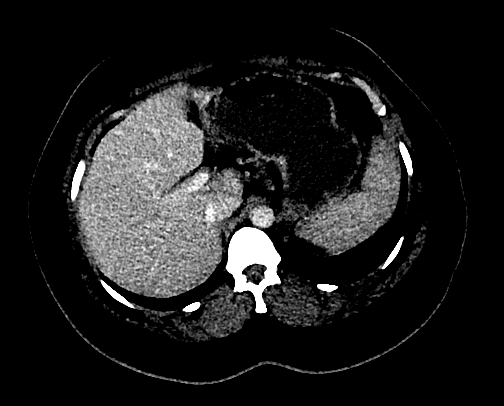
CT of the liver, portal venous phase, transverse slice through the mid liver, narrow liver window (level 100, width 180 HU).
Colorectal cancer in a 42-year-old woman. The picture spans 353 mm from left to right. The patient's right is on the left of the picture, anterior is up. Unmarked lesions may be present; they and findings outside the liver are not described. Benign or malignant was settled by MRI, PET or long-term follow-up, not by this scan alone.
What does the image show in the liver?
No focal lesion was marked in the liver shown. The liver measures about 115 HU.